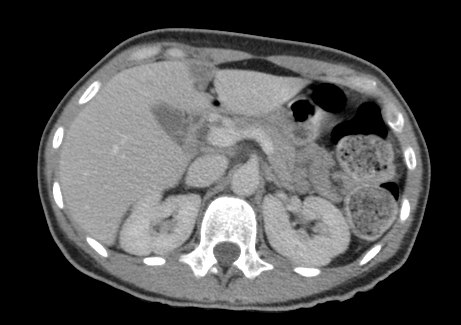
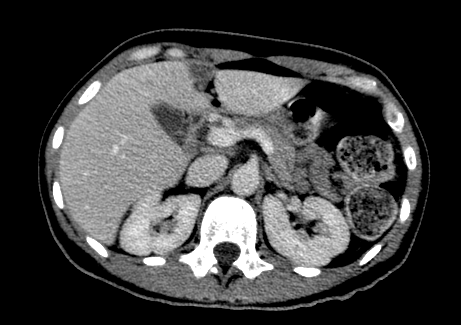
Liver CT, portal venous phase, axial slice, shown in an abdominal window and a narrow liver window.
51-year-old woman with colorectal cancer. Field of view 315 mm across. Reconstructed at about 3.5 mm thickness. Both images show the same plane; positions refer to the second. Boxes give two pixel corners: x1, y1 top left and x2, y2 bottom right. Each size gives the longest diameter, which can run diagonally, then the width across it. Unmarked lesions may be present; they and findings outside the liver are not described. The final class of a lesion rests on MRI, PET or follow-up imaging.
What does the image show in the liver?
Hypoattenuating lesion in the left lobe, about 1.9 x 1.6 cm.
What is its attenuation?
Its attenuation is about 45 HU; the background liver is about 100 HU.
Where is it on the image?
Location on the image: x1=186 y1=62 x2=212 y2=88.
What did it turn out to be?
It was classed as benign on MRI, PET or follow-up.